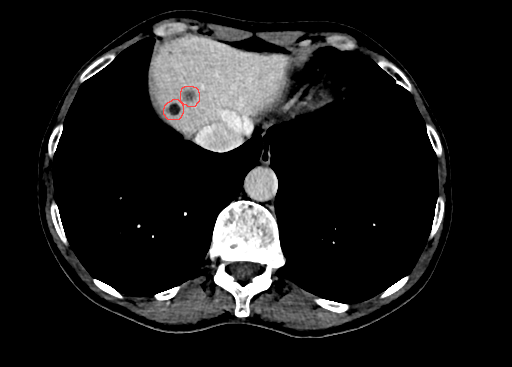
Abdominal CT with intravenous contrast, portal venous phase, axial slice through the superior part of the liver, narrow liver window (level 80, width 200 HU).
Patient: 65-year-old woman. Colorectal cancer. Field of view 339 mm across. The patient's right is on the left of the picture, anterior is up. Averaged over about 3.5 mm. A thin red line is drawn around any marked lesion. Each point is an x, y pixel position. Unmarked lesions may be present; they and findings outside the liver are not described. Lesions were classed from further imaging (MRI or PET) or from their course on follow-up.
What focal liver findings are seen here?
This slice shows two marked areas that are joined on neighboring slices.
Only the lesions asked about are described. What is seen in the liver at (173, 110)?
Rounded markedly hypoattenuating lesion in the liver, near the hepatic dome, about 10 x 9 mm. It measures about 5 HU relative to about 110 HU in the adjacent liver. Its margin is well defined. It proved benign.
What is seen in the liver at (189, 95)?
Rounded hypoattenuating lesion in the liver, near the hepatic dome, about 10 x 9 mm. Its attenuation is about 60 HU; the background liver is about 115 HU. Its margin is well defined. It was classed as benign.